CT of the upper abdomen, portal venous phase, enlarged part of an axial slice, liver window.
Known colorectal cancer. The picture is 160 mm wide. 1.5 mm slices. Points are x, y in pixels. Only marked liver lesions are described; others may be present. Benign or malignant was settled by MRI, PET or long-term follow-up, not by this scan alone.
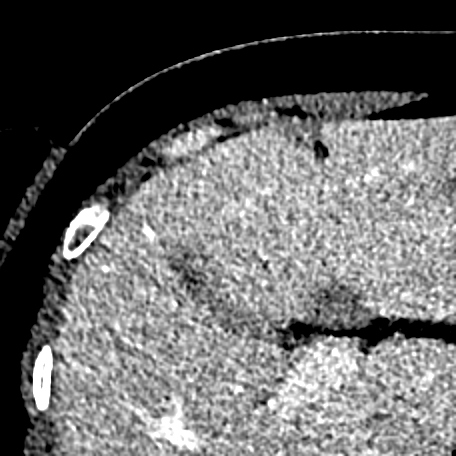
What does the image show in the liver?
Hypoattenuating focal lesion in the liver, about 14 x 11 mm.
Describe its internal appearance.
It measures about 75 HU relative to about 100 HU in the background liver.
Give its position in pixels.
It lies at (304, 133).
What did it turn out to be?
On further imaging or long-term follow-up, it proved benign.